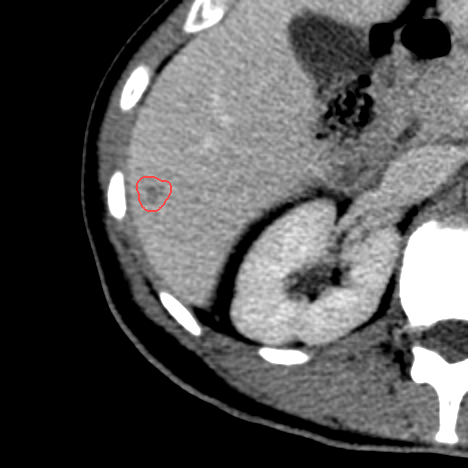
Abdominal CT with intravenous contrast, portal venous phase, zoomed axial slice, liver window, W 200 L 80.
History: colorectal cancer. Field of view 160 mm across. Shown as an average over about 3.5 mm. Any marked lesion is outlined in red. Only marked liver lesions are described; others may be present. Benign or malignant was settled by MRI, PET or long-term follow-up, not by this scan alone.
Findings: There is a hypoattenuating lesion in the right hepatic lobe, in its inferior part, measuring about 0.8 cm. It is too small to characterize on this CT alone.
IMPRESSION: Hypoattenuating lesion in the right hepatic lobe, up to 0.8 cm here.
Outcome: On further imaging or long-term follow-up, it proved benign.